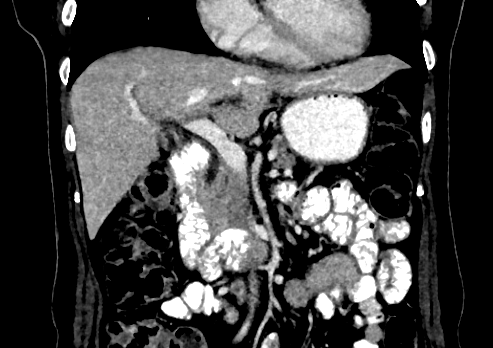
Abdominal CT with intravenous contrast, portal venous phase, coronal reconstruction, liver window, W 180 L 100.
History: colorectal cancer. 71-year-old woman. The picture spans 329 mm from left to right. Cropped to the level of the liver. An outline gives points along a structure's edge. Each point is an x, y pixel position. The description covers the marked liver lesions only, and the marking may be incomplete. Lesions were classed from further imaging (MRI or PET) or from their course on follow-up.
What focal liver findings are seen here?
No liver lesion was outlined on this plane. The liver measures about 115 HU.